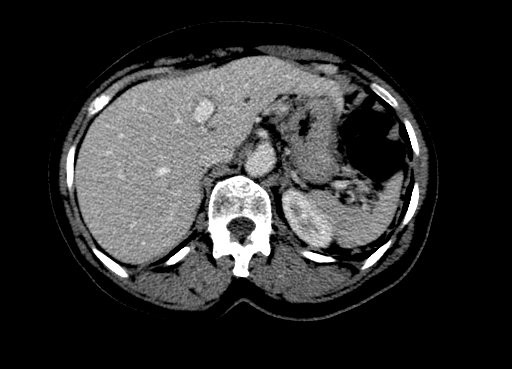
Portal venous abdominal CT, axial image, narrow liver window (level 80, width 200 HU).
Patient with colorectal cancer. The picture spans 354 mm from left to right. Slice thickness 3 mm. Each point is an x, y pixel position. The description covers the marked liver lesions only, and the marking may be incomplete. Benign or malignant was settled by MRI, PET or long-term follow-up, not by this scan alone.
Description: There is a hypoattenuating focal lesion in the liver, measuring about 6 mm. It is under 1 cm, too small to characterize on CT. Location on the image: (246, 100).
Conclusion: Hypoattenuating focal lesion in the liver, 6 mm on this slice.
Outcome: It was classed as benign on MRI, PET or follow-up.